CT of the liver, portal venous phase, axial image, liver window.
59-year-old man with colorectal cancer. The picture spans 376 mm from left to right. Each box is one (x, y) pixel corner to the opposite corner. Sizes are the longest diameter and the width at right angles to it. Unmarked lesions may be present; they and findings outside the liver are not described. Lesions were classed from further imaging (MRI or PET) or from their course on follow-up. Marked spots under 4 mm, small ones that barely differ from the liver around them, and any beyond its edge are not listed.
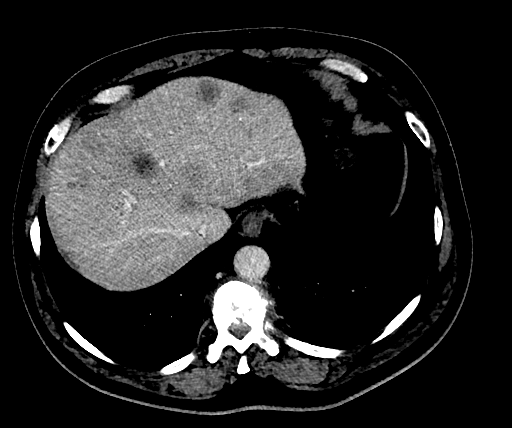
FINDINGS: This slice shows at least five marked liver lesions. (1) 21 by 17 mm hypoattenuating lesion in the liver, within (133, 149) to (158, 177). (2) 20 by 14 mm oval hypoattenuating lesion in the left liver lobe, about 55 HU, within (201, 79) to (221, 105). (3) Hypoattenuating lesion, 15 by 10 mm, about 60 HU, in the liver, with the slice passing through its inferior margin, within (182, 194) to (197, 212). (4) Mildly hypoattenuating focal lesion, 14 by 9 mm, about 60 HU, in the left hepatic lobe, within (230, 97) to (246, 112). (5) 7 by 5 mm hypoattenuating lesion in the right hepatic lobe, with the slice passing through its superior margin, within (67, 182) to (75, 188). Lesion 1's attenuation is about 40 HU; the background liver is about 75 HU.
Impression: Multiple liver lesions in both lobes, up to 21 mm here. All are hypoattenuating to the liver.
Final classification: All of them were malignant.